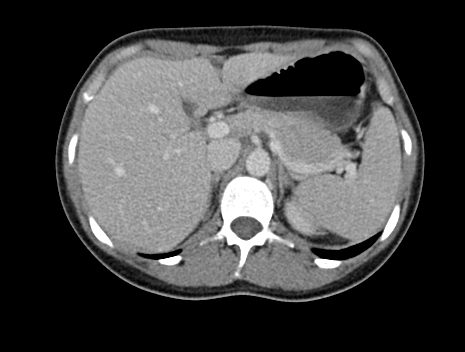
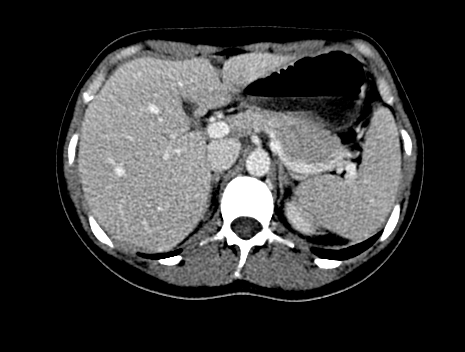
Liver CT with intravenous contrast, portal venous phase, axial image, shown in an abdominal window and a narrow liver window.
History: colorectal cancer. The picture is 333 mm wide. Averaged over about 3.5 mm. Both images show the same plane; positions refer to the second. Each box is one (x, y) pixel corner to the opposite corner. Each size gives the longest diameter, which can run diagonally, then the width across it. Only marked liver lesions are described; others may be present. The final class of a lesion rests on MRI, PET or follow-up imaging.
This slice shows a hypoattenuating focal lesion of about 7 mm in the left liver lobe. Its bounding box is (211, 58) to (220, 66). It was classed as benign.